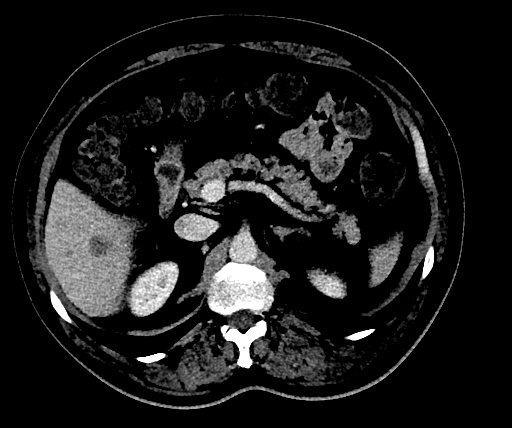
Abdominal CT with intravenous contrast, portal venous phase, axial slice, liver window.
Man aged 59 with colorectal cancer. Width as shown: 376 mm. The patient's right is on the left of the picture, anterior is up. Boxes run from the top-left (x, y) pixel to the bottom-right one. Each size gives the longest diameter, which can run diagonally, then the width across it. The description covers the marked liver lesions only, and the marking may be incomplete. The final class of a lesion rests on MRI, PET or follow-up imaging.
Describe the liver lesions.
Two marked liver lesions are seen on this slice.
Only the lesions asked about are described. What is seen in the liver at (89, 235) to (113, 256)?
Rounded hypoattenuating focal lesion in the right hepatic lobe, about 1.8 x 1.6 cm. It has about 30 HU lower attenuation than the background liver (50 versus 80 HU). It was classed as malignant.
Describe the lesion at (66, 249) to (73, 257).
Hypoattenuating focal lesion in the right liver lobe, posteriorly, about 0.7 x 0.5 cm. It is too small to characterize on this CT alone. MRI, PET or follow-up imaging showed it to be malignant.